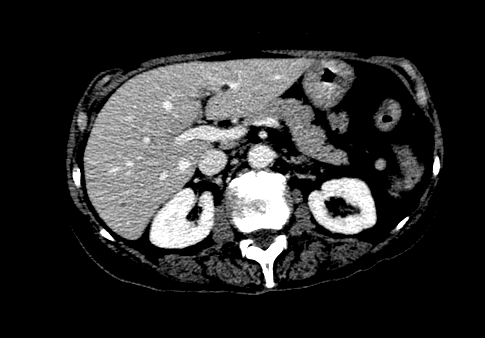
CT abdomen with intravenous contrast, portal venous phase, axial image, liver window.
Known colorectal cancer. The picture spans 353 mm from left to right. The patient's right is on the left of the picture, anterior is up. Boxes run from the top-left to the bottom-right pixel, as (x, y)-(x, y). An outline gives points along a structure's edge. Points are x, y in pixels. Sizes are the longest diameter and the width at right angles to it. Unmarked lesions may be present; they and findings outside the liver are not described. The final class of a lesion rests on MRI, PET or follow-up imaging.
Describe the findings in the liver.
Two focal liver lesions are marked on this slice. (1) 0.7 cm hypoattenuating lesion in the liver, outline (225, 84) (229, 87) (229, 90) (224, 92) (221, 90) (221, 87). (2) Hypoattenuating lesion, 0.5 cm, in the right liver lobe, posteriorly, within (120, 203)-(125, 208).
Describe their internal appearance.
They are too small to characterize on this CT alone.
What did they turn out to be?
MRI, PET or follow-up imaging showed both to be benign.